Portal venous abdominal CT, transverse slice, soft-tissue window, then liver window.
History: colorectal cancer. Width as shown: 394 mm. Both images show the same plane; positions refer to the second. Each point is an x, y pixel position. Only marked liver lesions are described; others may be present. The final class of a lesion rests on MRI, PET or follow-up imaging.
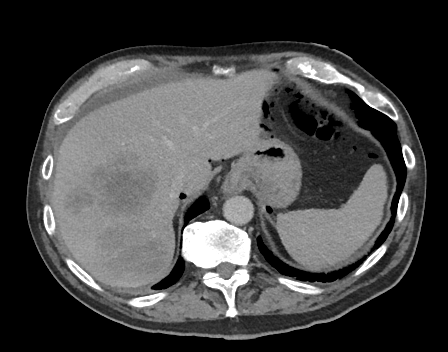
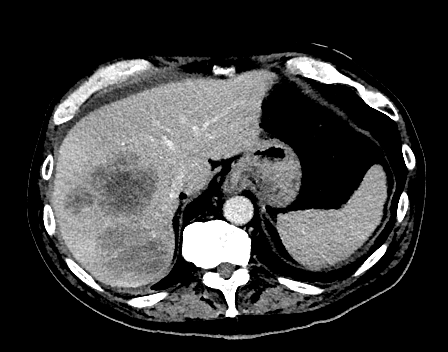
- Findings: This slice shows three marked areas that are joined on neighboring slices. (1) Heterogeneous lesion, 6.2 x 5.7 cm, in the right lobe, at (124, 190). (2) Mildly hypoattenuating mass, 6.3 x 4.7 cm, in the right hepatic lobe, at (134, 250). (3) Hypoattenuating lesion, 2.9 x 2.4 cm, in the right liver lobe, at (79, 199).
- Appearance: Part 1's attenuation varies from about 25 to 50 HU, relative to about 70 HU in the background liver.
- Outcome: Malignant lesion.